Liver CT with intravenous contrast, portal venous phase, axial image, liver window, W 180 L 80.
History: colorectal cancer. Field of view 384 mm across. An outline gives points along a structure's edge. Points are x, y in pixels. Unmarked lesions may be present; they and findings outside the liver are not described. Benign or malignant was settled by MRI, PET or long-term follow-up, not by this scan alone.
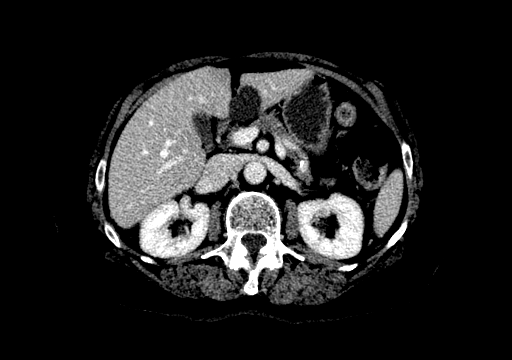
Liver: This slice shows a markedly hypoattenuating lesion of about 28 x 24 mm in the left liver lobe. It measures about 10 HU relative to about 100 HU in the background liver. It is well circumscribed. Its outline runs through (244, 86) (251, 86) (256, 89) (260, 98) (259, 115) (255, 118) (246, 120) (233, 119) (229, 114) (229, 104) (233, 97).
Summary: Markedly hypoattenuating lesion in the left liver lobe, 28 mm on this slice.
Outcome: On further imaging or long-term follow-up, it proved benign.